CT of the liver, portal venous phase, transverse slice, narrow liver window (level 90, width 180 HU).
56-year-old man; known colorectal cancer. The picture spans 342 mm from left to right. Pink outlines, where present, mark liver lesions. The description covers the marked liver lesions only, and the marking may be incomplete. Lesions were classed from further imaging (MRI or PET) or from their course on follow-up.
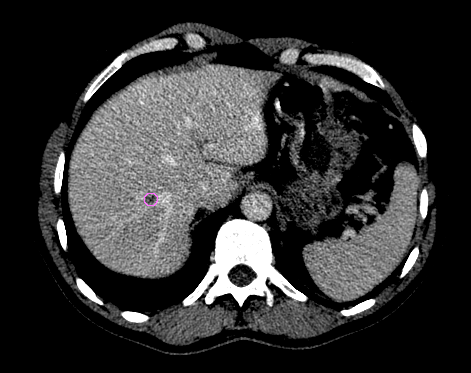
Description: Hypoattenuating focal lesion in the right lobe, about 0.6 cm. It is under 1 cm, too small to characterize on CT.
IMPRESSION: Hypoattenuating focal lesion in the right lobe, 0.6 cm on this slice.
Outcome: MRI, PET or follow-up imaging showed it to be benign.